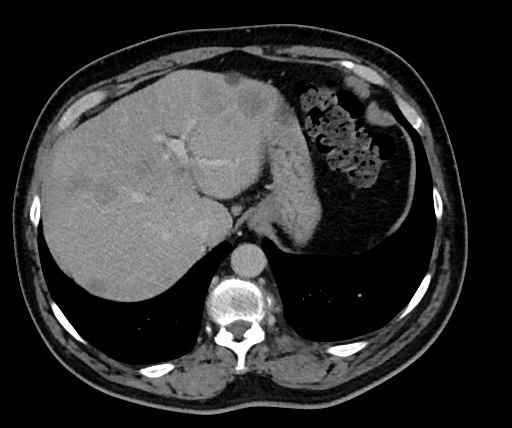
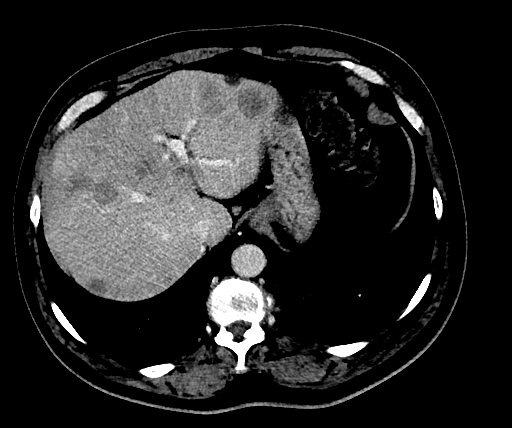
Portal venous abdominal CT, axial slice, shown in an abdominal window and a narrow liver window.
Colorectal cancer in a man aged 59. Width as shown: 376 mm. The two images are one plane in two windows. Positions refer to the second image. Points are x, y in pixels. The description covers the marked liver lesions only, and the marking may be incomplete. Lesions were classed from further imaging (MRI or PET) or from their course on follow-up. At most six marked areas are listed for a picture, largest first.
- Findings: This slice shows seven marked liver lesions. (1) 21 by 17 mm hypoattenuating lesion in the left hepatic lobe, at (251, 103). (2) Mildly hypoattenuating lesion, 17 by 14 mm, about 60 HU, in the right liver lobe, at (79, 181). (3) 17 by 14 mm rounded hypoattenuating lesion in the right hepatic lobe, about 65 HU, at (105, 193). (4) 14 by 11 mm mildly hypoattenuating focal lesion in the liver, about 55 HU, at (144, 170). (5) 13 by 11 mm markedly hypoattenuating focal lesion in the left liver lobe, subcapsular, about 15 HU, at (285, 113). (6) 12 by 9 mm markedly hypoattenuating lesion in the left lobe, subcapsular, about 5 HU, at (233, 78).
- Appearance: Lesion 1 has about 20 HU lower attenuation than the background liver (55 versus 75 HU).
- Impression: Multiple liver lesions in both lobes, up to 21 mm here. All are hypoattenuating to the liver.
- Outcome: Lesions 1, 2, 3, 4 and 5 were malignant; lesion 6 was benign.